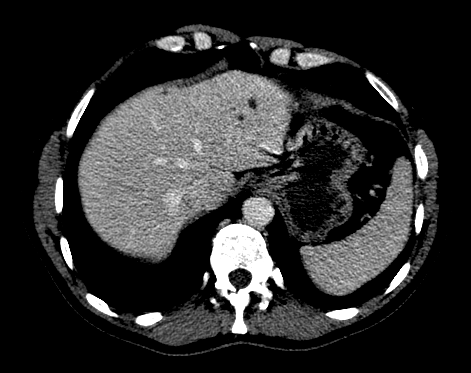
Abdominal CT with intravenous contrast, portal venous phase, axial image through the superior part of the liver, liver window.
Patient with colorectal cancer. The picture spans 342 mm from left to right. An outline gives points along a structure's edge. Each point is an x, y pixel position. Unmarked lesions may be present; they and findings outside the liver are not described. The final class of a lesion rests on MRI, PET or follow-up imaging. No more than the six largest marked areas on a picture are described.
Two marked liver lesions are seen on this slice. (1) 9 x 7 mm hypoattenuating lesion in the left liver lobe, outline 251,98 256,100 257,107 255,109 251,108 247,104 247,102. (2) Hypoattenuating lesion, 5 mm, in the left liver lobe, outline 239,115 242,115 244,117 242,120 238,119. They are too small to characterize on this CT alone. On further imaging or long-term follow-up, both proved benign.